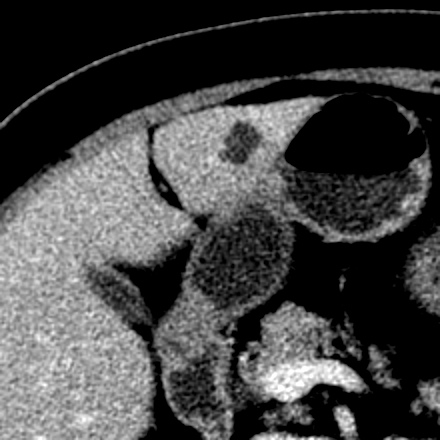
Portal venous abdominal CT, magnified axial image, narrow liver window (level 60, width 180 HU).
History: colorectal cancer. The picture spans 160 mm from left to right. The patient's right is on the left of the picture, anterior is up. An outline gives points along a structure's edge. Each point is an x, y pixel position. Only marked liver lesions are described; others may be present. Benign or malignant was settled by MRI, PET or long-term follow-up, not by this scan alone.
This slice shows a markedly hypoattenuating focal lesion of about 18 by 13 mm in the left liver lobe. It has about 70 HU lower attenuation than the background liver (10 versus 80 HU). It is well defined. Outline: (234, 120) (251, 122) (255, 131) (261, 132) (263, 136) (253, 155) (247, 158) (247, 163) (237, 167) (227, 161) (222, 163) (218, 157) (218, 152) (224, 147) (222, 138) (228, 135) (228, 128) (234, 125). It was classed as benign.